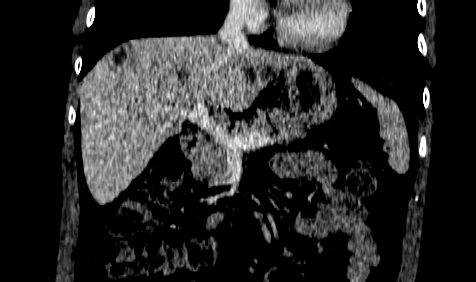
Portal venous abdominal CT, coronal reformatted image, liver window.
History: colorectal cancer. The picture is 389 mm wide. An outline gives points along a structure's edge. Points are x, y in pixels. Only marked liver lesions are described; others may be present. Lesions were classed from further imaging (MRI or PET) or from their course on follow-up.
Three focal liver lesions are marked on this plane. (1) Heterogeneous mass, 35 x 24 mm, in the left hepatic lobe, outline (267, 61) (269, 64) (275, 66) (277, 72) (275, 75) (266, 77) (265, 80) (260, 80) (257, 90) (253, 95) (247, 97) (245, 91) (246, 88) (251, 87) (251, 83) (246, 82) (243, 75) (243, 69) (246, 69) (247, 66) (252, 66) (252, 68) (258, 73). (2) Heterogeneous focal lesion, 29 x 21 mm, mostly 30 to 85 HU, in the right hepatic lobe, subcapsular, outline (130, 42) (137, 54) (137, 60) (135, 61) (135, 63) (133, 65) (129, 65) (128, 68) (106, 67) (106, 66) (118, 65) (106, 62) (110, 62) (112, 60) (111, 54) (114, 49) (117, 49) (118, 47) (127, 47). (3) 12 x 12 mm rounded hypoattenuating focal lesion in the liver, outline (178, 69) (189, 69) (190, 75) (187, 78) (186, 82) (181, 82) (180, 80) (178, 80) (177, 77). Lesion 1's attenuation varies from about 25 to 80 HU, relative to about 95 HU in the background liver. MRI, PET or follow-up imaging showed all of them to be benign.